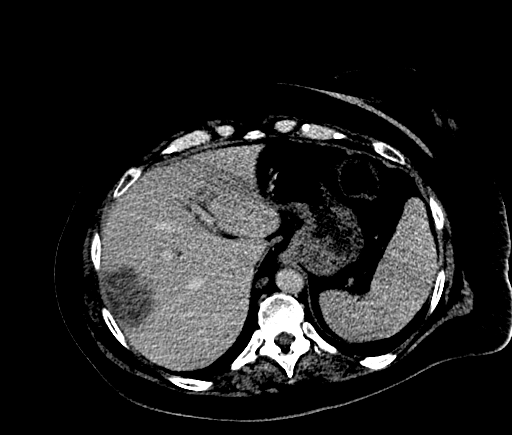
Liver CT, portal venous phase, axial, coronal and sagittal views through a lesion, liver window, W 150 L 80.
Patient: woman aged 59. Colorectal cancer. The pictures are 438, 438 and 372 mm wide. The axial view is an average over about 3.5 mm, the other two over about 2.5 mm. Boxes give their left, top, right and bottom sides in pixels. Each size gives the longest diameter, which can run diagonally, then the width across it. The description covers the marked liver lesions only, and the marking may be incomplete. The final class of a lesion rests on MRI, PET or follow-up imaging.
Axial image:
This slice shows a hypoattenuating mass of about 5.6 x 4.3 cm in the right liver lobe. Its attenuation is about 50 HU; the background liver is about 85 HU. Position: left=103, top=267, right=155, bottom=328.
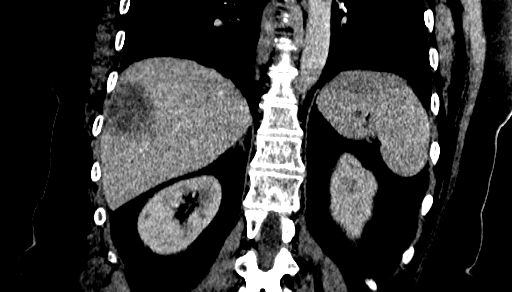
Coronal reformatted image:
4.9 x 4.5 cm. Location on the image: left=106, top=81, right=155, bottom=135.
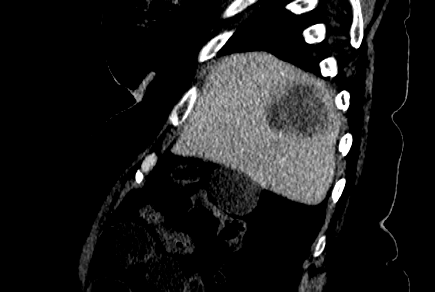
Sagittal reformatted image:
5.5 x 5.0 cm. It lies within left=267, top=81, right=328, bottom=136.
IMPRESSION: Over all slices, the lesion is 4.5 x 5.3 x 4.9 cm in extent (transverse x anteroposterior x craniocaudal), about 53 mL.
Outcome: It was classed as benign on MRI, PET or follow-up.